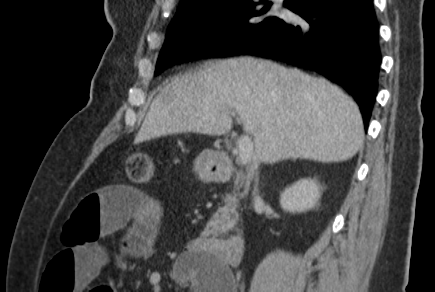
Abdominal CT with intravenous contrast, portal venous phase, sagittal reconstruction, abdominal window (level 40, width 400 HU).
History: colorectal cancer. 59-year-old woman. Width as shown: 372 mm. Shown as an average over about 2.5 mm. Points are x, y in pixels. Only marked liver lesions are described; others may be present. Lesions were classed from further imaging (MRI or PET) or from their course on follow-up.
Findings: Round hypoattenuating lesion in the liver, about 1.4 x 1.2 cm. It has about 20 HU lower attenuation than the background liver (55 versus 75 HU). Position: (165, 96).
Conclusion: Round hypoattenuating lesion of 1.4 cm in the liver.
Outcome: It was classed as benign on MRI, PET or follow-up.